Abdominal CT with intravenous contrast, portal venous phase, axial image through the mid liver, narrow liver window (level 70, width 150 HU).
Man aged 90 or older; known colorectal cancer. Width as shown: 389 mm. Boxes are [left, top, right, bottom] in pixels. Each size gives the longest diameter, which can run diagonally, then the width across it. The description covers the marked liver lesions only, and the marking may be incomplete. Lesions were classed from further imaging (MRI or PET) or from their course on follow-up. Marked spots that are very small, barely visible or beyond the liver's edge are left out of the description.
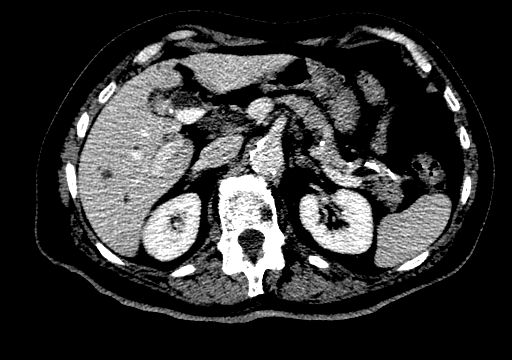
{"findings": "This slice shows at least three marked liver lesions. (1) 8 mm hypoattenuating lesion in the right hepatic lobe, with the slice passing through its inferior margin, within [102, 168, 111, 178]. (2) 9 x 6 mm hypoattenuating lesion in the right liver lobe, within [122, 193, 130, 204]. (3) 6 x 4 mm hypoattenuating lesion in the right hepatic lobe, within [132, 145, 139, 150]. Lesions 2 and 3 are too small to characterize.", "impression": "Multiple liver lesions in the right lobe, up to 9 mm here. All are hypoattenuating to the liver.", "outcome": "All of them were benign."}